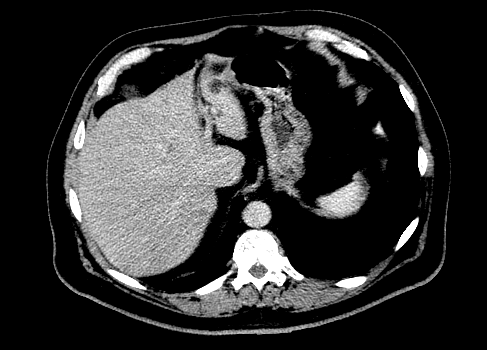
CT abdomen, transverse slice, liver window, W 180 L 40.
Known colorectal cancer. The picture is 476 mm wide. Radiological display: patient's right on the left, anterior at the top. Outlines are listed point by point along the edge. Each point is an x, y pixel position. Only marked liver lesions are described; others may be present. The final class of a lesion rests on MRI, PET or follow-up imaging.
This slice shows a markedly hypoattenuating focal lesion of about 16 by 12 mm in the liver. This slice passes through the inferior margin of the lesion. Its attenuation is about 10 HU; the background liver is about 65 HU. Its outline runs through (213, 77) (217, 77) (221, 83) (220, 88) (216, 93) (212, 92) (210, 90) (208, 81). MRI, PET or follow-up imaging showed it to be benign.